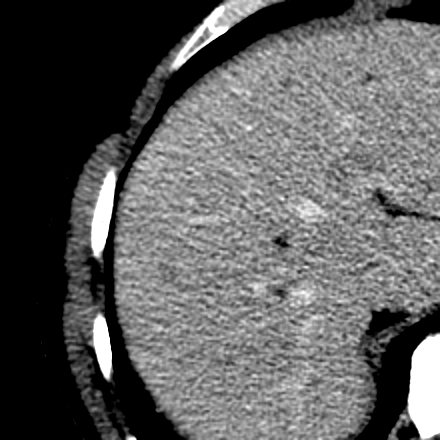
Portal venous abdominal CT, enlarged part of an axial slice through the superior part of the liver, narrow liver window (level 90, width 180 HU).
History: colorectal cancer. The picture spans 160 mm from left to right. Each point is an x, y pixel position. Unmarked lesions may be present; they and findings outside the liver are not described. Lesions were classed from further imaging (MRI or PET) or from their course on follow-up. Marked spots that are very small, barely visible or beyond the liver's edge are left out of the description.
- Findings: At least two marked liver lesions are seen on this slice. (1) Hypoattenuating lesion, 6 mm, in the right lobe, at (283, 241). (2) 6 mm hypoattenuating lesion in the liver, at (370, 78).
- Appearance: They are too small to characterize on this CT alone.
- Impression: Multiple liver lesions, up to 6 mm here.
- Outcome: On further imaging or long-term follow-up, both proved benign.